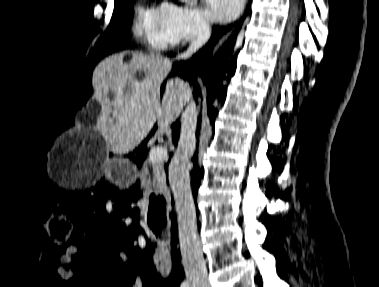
CT abdomen with intravenous contrast, portal venous phase, sagittal reformat, liver window.
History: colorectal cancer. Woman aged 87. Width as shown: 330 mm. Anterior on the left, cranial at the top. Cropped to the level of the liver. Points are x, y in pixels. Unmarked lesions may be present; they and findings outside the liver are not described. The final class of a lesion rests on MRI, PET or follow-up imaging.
Findings: Six marked areas are seen in the liver on this plane. Some of them are parts of one outlined lesion. (1) 59 x 52 mm hypoattenuating mass lesion in the left liver lobe, extending to the liver capsule, at (76, 161). (2) 26 x 19 mm ovoid markedly hypoattenuating lesion in the left hepatic lobe, subcapsular, about 15 HU, at (90, 113). (3) 14 x 10 mm hypoattenuating lesion in the left liver lobe, about 35 HU, at (139, 74). (4) 10 x 9 mm hypoattenuating lesion in the left liver lobe, at (127, 89). (5) 12 x 8 mm hypoattenuating lesion in the left lobe, about 40 HU, at (109, 93). (6) 10 x 8 mm hypoattenuating lesion in the left liver lobe, at (127, 57). Area 1's attenuation is about 20 HU; the background liver is about 85 HU.
Impression: Multiple liver lesions in the left lobe, up to 59 mm here. All are hypoattenuating to the liver.
Outcome: Malignant: areas 1, 3, 4 and 5. Benign: areas 2 and 6.